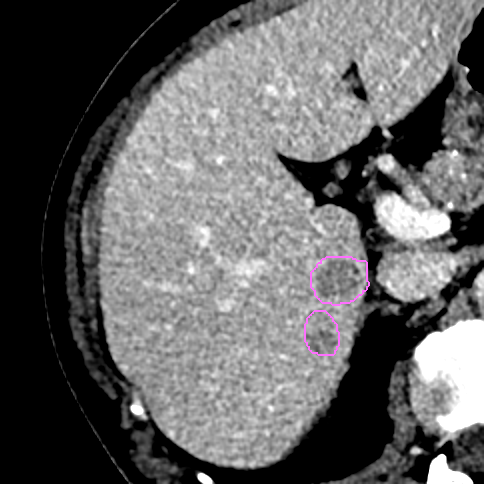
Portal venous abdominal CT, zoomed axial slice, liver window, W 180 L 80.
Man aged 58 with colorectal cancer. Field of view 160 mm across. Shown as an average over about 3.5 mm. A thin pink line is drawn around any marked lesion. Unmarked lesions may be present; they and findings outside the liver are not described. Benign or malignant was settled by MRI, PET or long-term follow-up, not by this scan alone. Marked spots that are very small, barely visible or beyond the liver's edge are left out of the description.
A hypoattenuating lesion is seen in the right liver lobe; it measures about 19 by 15 mm on this slice. It has about 25 HU lower attenuation than the background liver (80 versus 105 HU). It proved malignant.